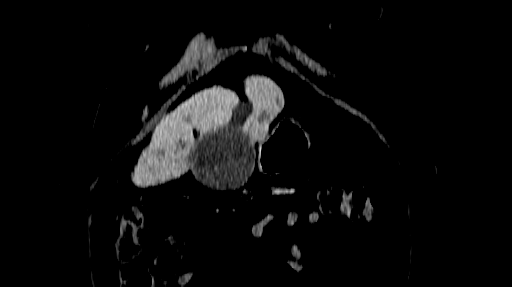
Portal venous CT of the liver, coronal reformatted image, narrow liver window (level 70, width 160 HU).
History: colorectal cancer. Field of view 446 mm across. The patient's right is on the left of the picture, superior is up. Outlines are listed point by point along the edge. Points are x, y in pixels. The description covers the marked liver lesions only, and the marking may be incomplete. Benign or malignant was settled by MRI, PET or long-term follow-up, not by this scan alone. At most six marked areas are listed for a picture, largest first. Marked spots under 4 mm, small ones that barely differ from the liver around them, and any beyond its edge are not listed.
Findings: At least six marked liver lesions are seen on this plane. (1) 62 by 60 mm hypoattenuating mass in the left lobe, extending to the liver capsule, outline 227,124 243,126 248,136 253,138 251,150 257,157 252,162 252,171 243,185 207,187 196,178 190,152 195,150 192,148 194,140 201,138 207,131 221,129. (2) 23 by 16 mm markedly hypoattenuating lesion in the left lobe, about 15 HU, outline 238,101 245,101 246,103 250,103 251,113 247,115 248,120 247,121 230,120 232,119 232,113. (3) 11 by 9 mm hypoattenuating lesion in the left lobe, about 50 HU, outline 263,110 267,110 268,114 270,115 267,121 260,121 259,115 262,114. (4) 11 by 9 mm hypoattenuating lesion in the liver, about 50 HU, outline 181,138 182,140 188,140 189,142 189,144 185,148 179,148 178,146 178,142. (5) Hypoattenuating lesion, 8 mm, in the liver, with the plane passing through its anterior margin, outline 157,149 164,149 163,155 159,155. (6) Hypoattenuating lesion, 7 mm, in the liver, outline 185,115 190,115 190,121 185,121. Lesion 6 is too small to characterize on this CT alone. Lesion 1 has about 55 HU lower attenuation than the background liver (25 versus 80 HU).
IMPRESSION: Multiple liver lesions, up to 62 mm here. All are hypoattenuating to the liver.
Final class: Lesions 1, 3, 4, 5 and 6 were malignant; lesion 2 was benign.